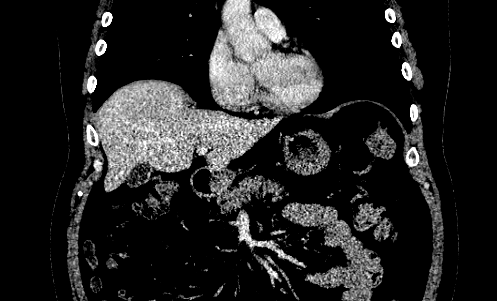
Liver CT, portal venous phase, coronal reformatted image, liver window.
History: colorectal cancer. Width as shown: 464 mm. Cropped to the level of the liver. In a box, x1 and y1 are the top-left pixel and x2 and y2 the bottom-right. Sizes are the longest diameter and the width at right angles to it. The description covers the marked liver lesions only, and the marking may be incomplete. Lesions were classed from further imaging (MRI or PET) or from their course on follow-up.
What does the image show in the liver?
No focal lesion was marked in the liver shown. Liver attenuation is about 95 HU.